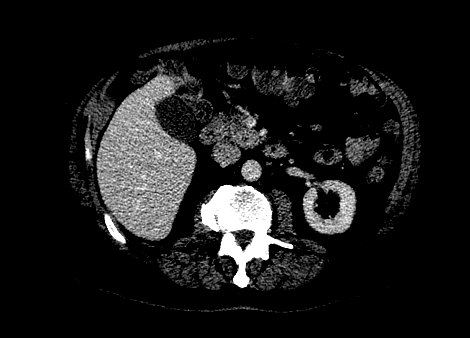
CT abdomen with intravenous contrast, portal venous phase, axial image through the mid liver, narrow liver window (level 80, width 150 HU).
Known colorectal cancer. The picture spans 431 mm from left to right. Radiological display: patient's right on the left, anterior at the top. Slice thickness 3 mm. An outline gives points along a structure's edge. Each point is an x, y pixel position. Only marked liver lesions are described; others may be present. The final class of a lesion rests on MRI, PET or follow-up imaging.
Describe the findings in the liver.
No focal lesion was marked in the liver shown. The liver measures about 95 HU.